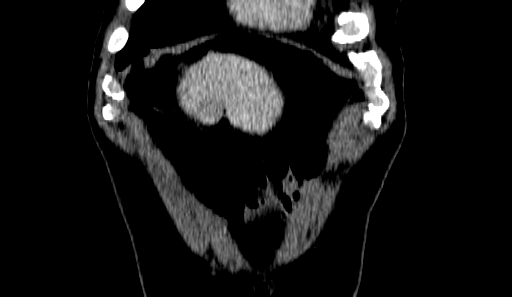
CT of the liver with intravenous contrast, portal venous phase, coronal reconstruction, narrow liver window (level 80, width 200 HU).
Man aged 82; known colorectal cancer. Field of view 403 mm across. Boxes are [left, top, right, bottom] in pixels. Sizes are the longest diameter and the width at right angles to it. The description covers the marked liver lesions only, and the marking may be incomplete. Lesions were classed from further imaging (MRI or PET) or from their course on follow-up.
- Findings: There is a mildly hypoattenuating focal lesion in the left lobe, measuring about 2.0 x 1.0 cm.
- Appearance: Its attenuation is about 85 HU; the background liver is about 100 HU.
- Position: Its bounding box is [199, 102, 222, 113].
- Impression: Mildly hypoattenuating focal lesion of 2.0 cm in the left lobe.
- Outcome: MRI, PET or follow-up imaging showed it to be benign.